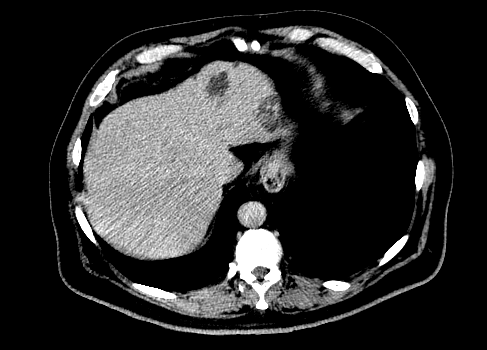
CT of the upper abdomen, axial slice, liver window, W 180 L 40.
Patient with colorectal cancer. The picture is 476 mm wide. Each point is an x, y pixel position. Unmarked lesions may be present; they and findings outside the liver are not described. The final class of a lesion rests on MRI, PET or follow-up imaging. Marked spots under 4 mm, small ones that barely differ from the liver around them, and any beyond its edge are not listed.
Liver: This slice shows at least four marked liver lesions. (1) Ovoid heterogeneous mass, 37 x 22 mm, in the left liver lobe, at (267, 118). (2) 33 x 23 mm markedly hypoattenuating lesion in the liver, at (216, 86). (3) Hypoattenuating focal lesion, 8 x 5 mm, in the left lobe, subcapsular, at (236, 63). (4) Hypoattenuating lesion, 5 mm, in the liver, subcapsular, at (194, 76). Lesions 3 and 4 are under 1 cm, too small to characterize on CT. Most of lesion 1 measures between 10 and 40 HU, relative to about 65 HU in the background liver.
Summary: Multiple liver lesions, up to 37 mm here.
Final classification: All of them were benign.